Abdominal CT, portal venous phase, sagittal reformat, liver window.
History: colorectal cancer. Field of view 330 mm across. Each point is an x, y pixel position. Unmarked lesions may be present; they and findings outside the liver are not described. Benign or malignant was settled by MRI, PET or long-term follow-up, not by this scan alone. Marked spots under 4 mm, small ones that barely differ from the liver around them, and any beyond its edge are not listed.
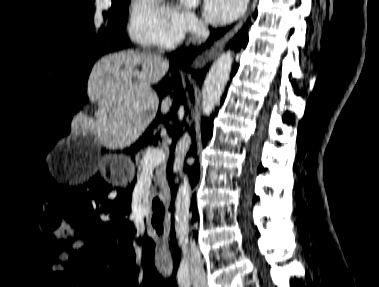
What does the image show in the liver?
At least three marked liver lesions are seen on this plane.
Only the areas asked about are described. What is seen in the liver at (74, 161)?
Markedly hypoattenuating lesion in the left lobe, extending to the liver capsule, about 52 by 46 mm. It measures about 20 HU relative to about 85 HU in the background liver. It proved malignant.
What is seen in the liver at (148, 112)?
Ovoid hypoattenuating lesion in the left hepatic lobe, subcapsular, about 11 by 8 mm. It has about 25 HU lower attenuation than the background liver (60 versus 85 HU). It proved to be malignant.
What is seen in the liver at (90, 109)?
Markedly hypoattenuating focal lesion in the left hepatic lobe, subcapsular, about 18 by 10 mm. It has about 65 HU lower attenuation than the background liver (20 versus 85 HU). Its margin is well defined. It proved benign.